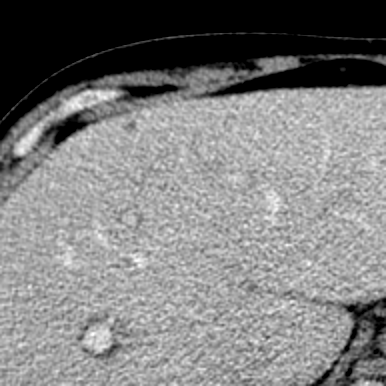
Abdominal CT with intravenous contrast, enlarged axial view, narrow liver window (level 40, width 180 HU).
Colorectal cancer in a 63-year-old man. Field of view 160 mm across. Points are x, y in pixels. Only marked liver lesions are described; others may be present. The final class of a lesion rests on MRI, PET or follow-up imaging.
FINDINGS: There is a hypoattenuating lesion in the liver, measuring about 0.6 x 0.4 cm. It is too small to characterize. It lies at (131, 125).
Impression: Hypoattenuating lesion of 0.6 cm in the liver.
Outcome: MRI, PET or follow-up imaging showed it to be benign.